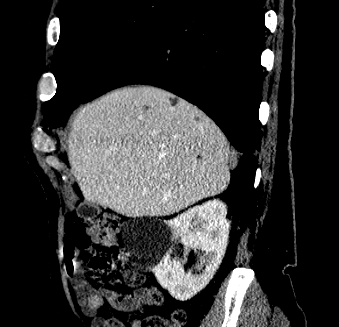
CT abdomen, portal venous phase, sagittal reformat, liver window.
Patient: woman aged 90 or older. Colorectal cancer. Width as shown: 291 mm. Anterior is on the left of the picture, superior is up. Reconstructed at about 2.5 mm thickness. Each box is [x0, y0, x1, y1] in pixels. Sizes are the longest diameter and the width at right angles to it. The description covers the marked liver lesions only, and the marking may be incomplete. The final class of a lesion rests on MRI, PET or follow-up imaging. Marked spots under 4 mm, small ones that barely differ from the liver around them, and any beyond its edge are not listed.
This plane shows at least four marked liver lesions. (1) 1.0 x 0.8 cm hypoattenuating lesion in the right liver lobe, subcapsular, within [169, 95, 179, 105]. (2) 0.5 cm hypoattenuating lesion in the right lobe, within [143, 104, 148, 108]. (3) Hypoattenuating lesion, 0.5 cm, in the right hepatic lobe, within [195, 116, 199, 120]. (4) Hypoattenuating focal lesion, 0.6 x 0.3 cm, in the right liver lobe, within [196, 155, 202, 158]. Lesions 2, 3 and 4 are under 1 cm, too small to characterize on CT. All of them were classed as benign on MRI, PET or follow-up.